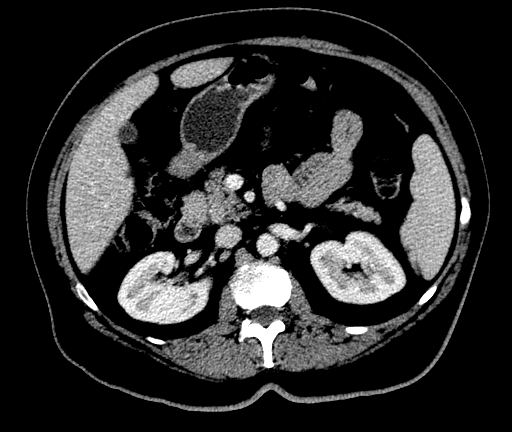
Abdominal CT, portal venous phase, transverse slice, liver window.
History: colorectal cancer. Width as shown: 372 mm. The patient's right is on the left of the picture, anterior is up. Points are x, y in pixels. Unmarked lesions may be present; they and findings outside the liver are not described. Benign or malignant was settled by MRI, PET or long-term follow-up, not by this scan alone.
Hypoattenuating lesion in the right hepatic lobe, inferiorly, subcapsular, about 5 by 3 mm. This is a slice through the inferior margin of the lesion. It is too small to characterize on this CT alone. It lies at (128, 174). On further imaging or long-term follow-up, it proved benign.